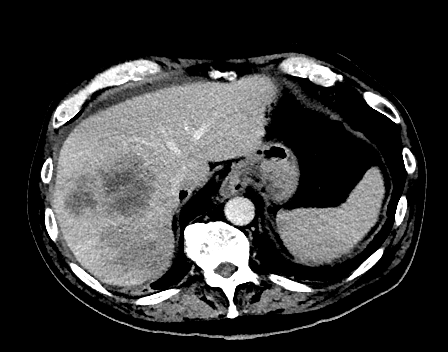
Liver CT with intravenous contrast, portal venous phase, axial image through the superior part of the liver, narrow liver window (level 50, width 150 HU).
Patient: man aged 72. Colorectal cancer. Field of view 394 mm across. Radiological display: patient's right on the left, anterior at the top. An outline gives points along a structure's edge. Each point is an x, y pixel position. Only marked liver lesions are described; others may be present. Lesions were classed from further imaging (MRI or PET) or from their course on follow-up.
- Findings: One marked liver lesion is cut in three separate parts on this slice. (1) Heterogeneous mass, 59 by 57 mm, in the right liver lobe, outline 132,155 141,158 143,161 142,172 151,170 154,173 157,178 157,187 149,205 140,214 129,218 112,217 108,212 112,197 106,198 102,194 101,181 95,171 98,168 113,169 120,161. (2) Mildly hypoattenuating lesion, 54 by 35 mm, about 55 HU, in the right hepatic lobe, posteriorly, outline 115,225 124,226 130,230 140,240 154,241 156,246 155,265 150,267 139,266 126,267 119,264 115,260 113,260 112,257 117,250 110,248 104,244 104,233 107,229. (3) 42 by 30 mm hypoattenuating mass lesion in the right lobe, about 50 HU, outline 84,174 92,174 95,177 95,181 97,185 96,196 98,199 98,207 88,217 84,218 74,217 65,210 64,203 69,192 73,188 76,179 79,176.
- Appearance: Part 1's attenuation varies from about 30 to 55 HU, relative to about 70 HU in the background liver.
- Outcome: Malignant.